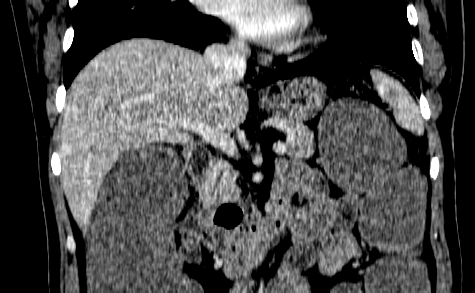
Portal venous CT of the liver, coronal reformatted image, liver window.
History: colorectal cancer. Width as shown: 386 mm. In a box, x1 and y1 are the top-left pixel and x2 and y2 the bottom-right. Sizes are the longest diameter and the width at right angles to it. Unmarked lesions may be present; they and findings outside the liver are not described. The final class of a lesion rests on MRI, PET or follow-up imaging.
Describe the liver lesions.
No focal liver lesion is marked on this plane.